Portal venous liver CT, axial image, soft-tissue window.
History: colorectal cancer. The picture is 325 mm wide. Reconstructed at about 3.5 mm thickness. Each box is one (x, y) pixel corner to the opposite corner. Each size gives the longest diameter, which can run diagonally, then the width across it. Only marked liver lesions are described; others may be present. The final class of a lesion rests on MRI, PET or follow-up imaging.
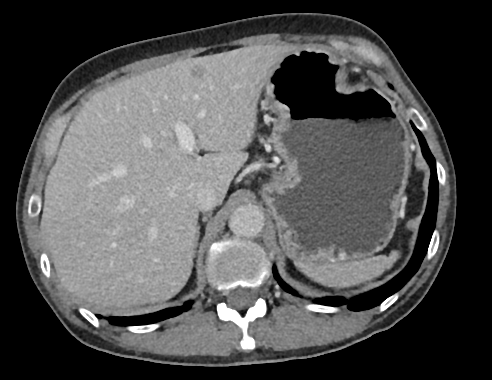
FINDINGS: Round hypoattenuating lesion in the left hepatic lobe, about 10 by 10 mm. Its attenuation is about 80 HU; the background liver is about 110 HU. Position: (193, 65) to (207, 79).
IMPRESSION: Round hypoattenuating lesion of 10 mm in the left hepatic lobe.
Outcome: Malignant.